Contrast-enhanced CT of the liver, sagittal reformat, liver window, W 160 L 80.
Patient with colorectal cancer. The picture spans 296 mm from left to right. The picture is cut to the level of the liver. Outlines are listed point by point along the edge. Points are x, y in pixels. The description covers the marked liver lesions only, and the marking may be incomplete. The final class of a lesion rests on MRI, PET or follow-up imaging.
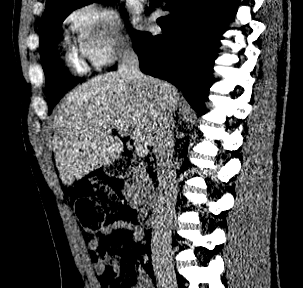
An ovoid mildly hypoattenuating focal lesion is seen in the left lobe; it measures about 1.4 x 1.0 cm on this plane. Its attenuation is about 70 HU; the background liver is about 85 HU. Outline: 56,126 64,126 64,128 62,130 62,136 54,136 54,128. It proved to be malignant.